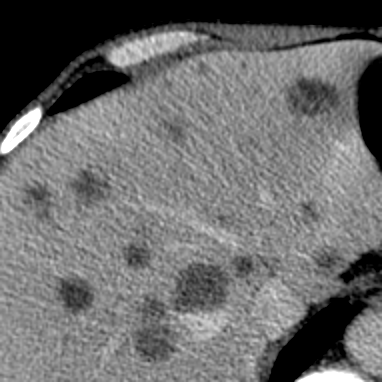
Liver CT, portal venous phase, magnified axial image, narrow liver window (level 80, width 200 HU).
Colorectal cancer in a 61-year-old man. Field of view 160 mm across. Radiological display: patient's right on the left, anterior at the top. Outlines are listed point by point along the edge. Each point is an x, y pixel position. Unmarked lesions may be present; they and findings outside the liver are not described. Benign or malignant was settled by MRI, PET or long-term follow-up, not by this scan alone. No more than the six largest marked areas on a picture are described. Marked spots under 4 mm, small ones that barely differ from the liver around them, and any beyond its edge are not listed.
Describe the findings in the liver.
At least 11 marked liver lesions are seen on this slice. (1) Hypoattenuating lesion, 50 by 25 mm, mainly in the right lobe, outline 198,264 225,272 227,293 223,303 211,311 170,311 167,321 177,334 173,351 161,361 148,361 134,345 134,336 140,327 136,313 138,306 146,296 157,296 162,302 167,302 172,297 172,288 180,270. (2) Ovoid hypoattenuating focal lesion, 23 by 16 mm, in the left hepatic lobe, outline 300,78 313,78 335,86 341,94 339,107 315,117 294,113 288,105 288,90. (3) Round hypoattenuating lesion, 17 by 15 mm, in the right lobe, outline 80,172 91,172 96,176 109,178 111,182 109,199 95,207 80,205 72,189 72,182. (4) Round hypoattenuating focal lesion, 16 by 14 mm, in the right liver lobe, outline 72,278 85,282 91,288 93,301 87,311 79,313 68,311 58,299 60,282. (5) Oval hypoattenuating lesion, 16 by 11 mm, in the right hepatic lobe, outline 32,184 41,184 51,192 53,207 49,219 38,219 34,215 34,210 24,203 26,188. (6) 11 by 10 mm hypoattenuating focal lesion in the right lobe, outline 138,238 139,243 149,252 149,261 145,267 130,267 126,261 126,248 135,244.
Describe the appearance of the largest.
Lesion 1 measures about 45 HU relative to about 90 HU in the background liver.
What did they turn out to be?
On further imaging or long-term follow-up, those listed proved malignant.